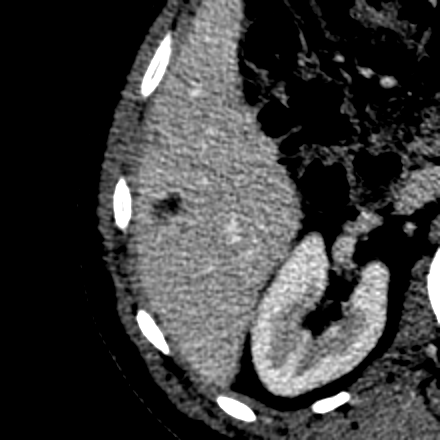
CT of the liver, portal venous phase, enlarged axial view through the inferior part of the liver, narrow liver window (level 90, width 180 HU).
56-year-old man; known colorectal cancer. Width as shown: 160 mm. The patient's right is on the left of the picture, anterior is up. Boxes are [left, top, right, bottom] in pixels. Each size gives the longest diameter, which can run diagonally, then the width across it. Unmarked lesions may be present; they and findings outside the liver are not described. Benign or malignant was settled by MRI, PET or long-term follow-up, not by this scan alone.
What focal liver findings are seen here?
This slice shows an ovoid hypoattenuating focal lesion of about 14 x 9 mm in the right hepatic lobe, inferiorly.
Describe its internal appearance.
Its attenuation is about 25 HU; the background liver is about 95 HU. It is well circumscribed.
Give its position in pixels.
Location on the image: [152, 194, 181, 225].
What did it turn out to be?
It was classed as benign on MRI, PET or follow-up.